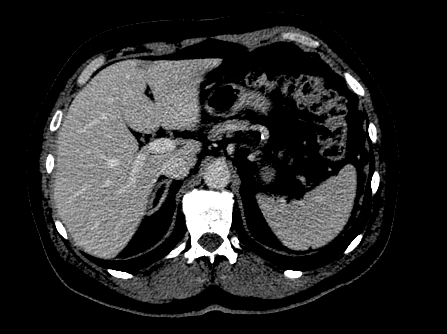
Portal venous abdominal CT, axial slice, liver window.
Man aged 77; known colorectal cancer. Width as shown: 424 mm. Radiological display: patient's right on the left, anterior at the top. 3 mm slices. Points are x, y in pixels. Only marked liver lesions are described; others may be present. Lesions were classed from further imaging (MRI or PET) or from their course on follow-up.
This slice shows a hypoattenuating lesion of about 12 x 7 mm in the liver, subcapsular. Its attenuation is about 75 HU; the background liver is about 105 HU. It lies at (140, 64). It was classed as benign.